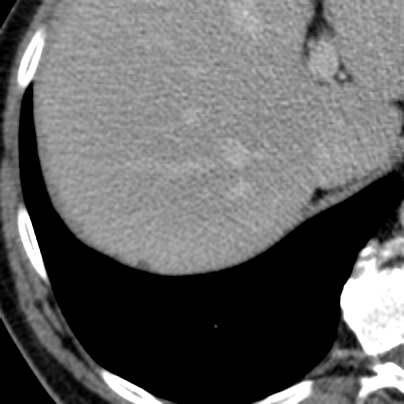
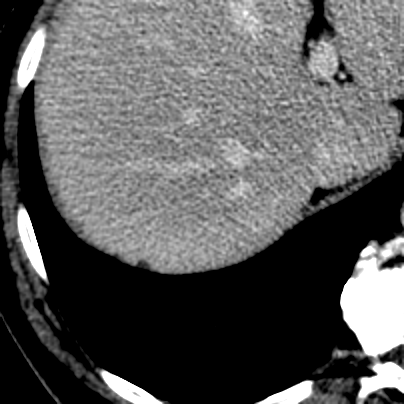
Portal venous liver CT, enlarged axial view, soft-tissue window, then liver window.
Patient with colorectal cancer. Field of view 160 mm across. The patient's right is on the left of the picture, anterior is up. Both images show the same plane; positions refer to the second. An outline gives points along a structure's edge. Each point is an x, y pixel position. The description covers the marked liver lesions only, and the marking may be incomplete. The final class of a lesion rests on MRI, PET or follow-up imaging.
Description: This slice shows a hypoattenuating lesion of about 0.6 cm in the right lobe, posteriorly, subcapsular. It is too small to characterize on this CT alone. Its outline runs through (144, 256) (149, 262) (149, 271) (136, 267) (136, 262).
Conclusion: Hypoattenuating lesion of 0.6 cm in the right lobe.
Outcome: It was classed as benign on MRI, PET or follow-up.